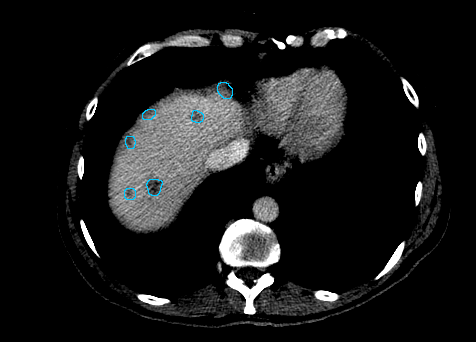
Liver CT with intravenous contrast, portal venous phase, axial slice, liver window.
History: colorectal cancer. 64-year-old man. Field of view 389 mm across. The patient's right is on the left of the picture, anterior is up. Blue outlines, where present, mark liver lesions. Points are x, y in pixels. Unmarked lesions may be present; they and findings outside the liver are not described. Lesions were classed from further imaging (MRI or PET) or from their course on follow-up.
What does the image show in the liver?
This slice shows six marked liver lesions.
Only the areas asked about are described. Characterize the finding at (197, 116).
Hypoattenuating lesion in the liver, about 7 mm. It is under 1 cm, too small to characterize on CT. MRI, PET or follow-up imaging showed it to be benign.
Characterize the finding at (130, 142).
Hypoattenuating lesion in the right lobe, about 8 by 5 mm. This slice passes through the superior margin of the lesion. It was classed as benign.
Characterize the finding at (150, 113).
Hypoattenuating lesion in the liver, about 9 by 5 mm. This slice passes through the superior margin of the lesion. It proved benign.